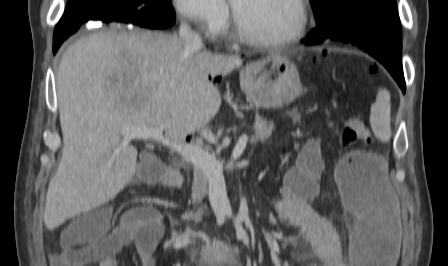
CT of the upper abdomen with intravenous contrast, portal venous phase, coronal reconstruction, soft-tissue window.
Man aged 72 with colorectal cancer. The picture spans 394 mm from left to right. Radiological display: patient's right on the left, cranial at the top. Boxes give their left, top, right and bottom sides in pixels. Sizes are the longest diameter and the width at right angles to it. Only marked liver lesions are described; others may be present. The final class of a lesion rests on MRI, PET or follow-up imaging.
Findings: Hypoattenuating mass in the right hepatic lobe, about 64 x 46 mm. This plane passes through the anterior margin of the lesion. It has about 20 HU lower attenuation than the background liver (55 versus 75 HU). Location on the image: left=104, top=46, right=157, bottom=113.
Summary: Hypoattenuating mass in the right hepatic lobe, 64 mm on this plane.
Final classification: Malignant lesion.